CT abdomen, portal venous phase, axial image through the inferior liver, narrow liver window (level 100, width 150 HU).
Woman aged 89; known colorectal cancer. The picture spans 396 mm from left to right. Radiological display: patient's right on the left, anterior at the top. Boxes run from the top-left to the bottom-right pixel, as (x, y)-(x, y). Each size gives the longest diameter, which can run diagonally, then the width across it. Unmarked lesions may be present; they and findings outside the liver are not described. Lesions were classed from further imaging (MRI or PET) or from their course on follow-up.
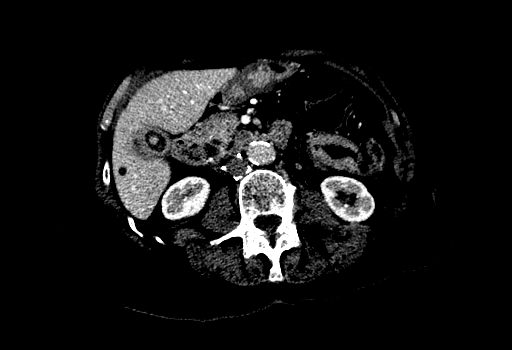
There is a hypoattenuating lesion in the right liver lobe, inferiorly, measuring about 0.8 cm. Location on the image: (118, 166)-(126, 176). It was classed as benign.